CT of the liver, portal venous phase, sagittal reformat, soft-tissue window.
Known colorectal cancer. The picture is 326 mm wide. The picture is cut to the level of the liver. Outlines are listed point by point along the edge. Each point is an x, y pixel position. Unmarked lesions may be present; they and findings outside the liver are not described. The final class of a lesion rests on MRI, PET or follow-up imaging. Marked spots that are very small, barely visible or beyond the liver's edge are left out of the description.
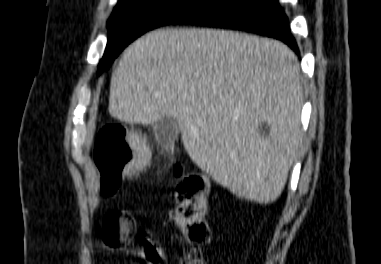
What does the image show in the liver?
This plane shows a markedly hypoattenuating lesion of about 14 x 12 mm in the right lobe, posteriorly.
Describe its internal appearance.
Its attenuation is about 0 HU; the background liver is about 70 HU. Its margin is well defined.
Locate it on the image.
Outline: 259,122 267,122 269,124 270,126 269,135 266,135 265,137 263,135 259,135 259,132 257,131 259,130 257,127.
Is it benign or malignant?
It was classed as benign on MRI, PET or follow-up.